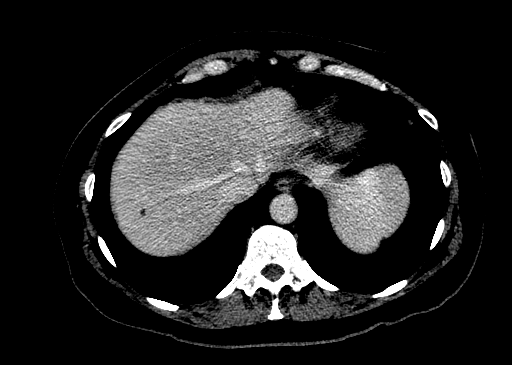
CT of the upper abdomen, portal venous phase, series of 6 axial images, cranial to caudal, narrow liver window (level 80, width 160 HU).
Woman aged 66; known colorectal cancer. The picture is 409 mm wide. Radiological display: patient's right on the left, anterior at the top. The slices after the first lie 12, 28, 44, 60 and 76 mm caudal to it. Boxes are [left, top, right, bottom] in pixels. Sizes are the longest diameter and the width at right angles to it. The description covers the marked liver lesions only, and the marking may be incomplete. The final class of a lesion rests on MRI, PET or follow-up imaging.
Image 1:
A hypoattenuating lesion is seen in the right liver lobe, near the dome; it measures about 0.7 cm on this slice. It is too small to characterize on this CT alone. Position: [140, 208, 146, 216].
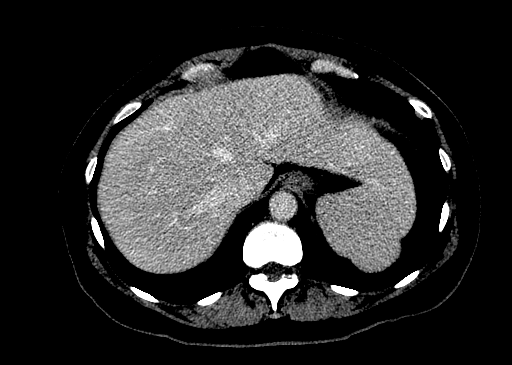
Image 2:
No liver lesion is outlined on this slice. The liver measures about 95 HU.
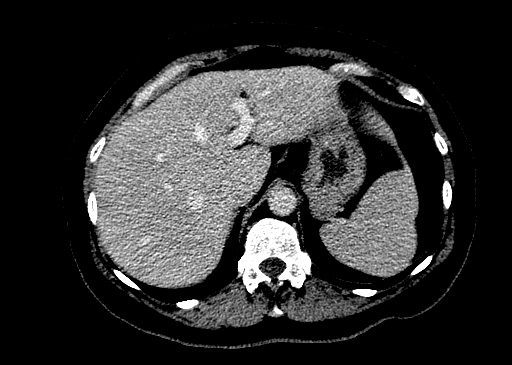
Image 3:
No focal lesion was marked in the liver shown. The liver measures about 95 HU.
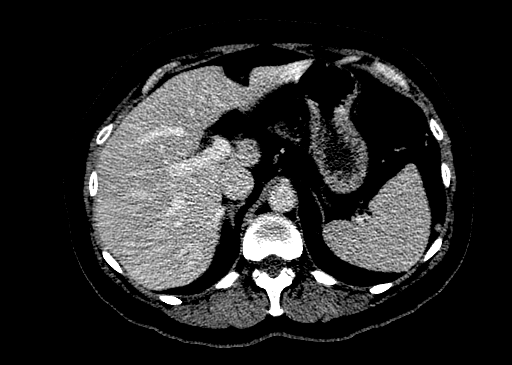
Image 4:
No focal liver lesion is marked on this slice. The liver measures about 100 HU.
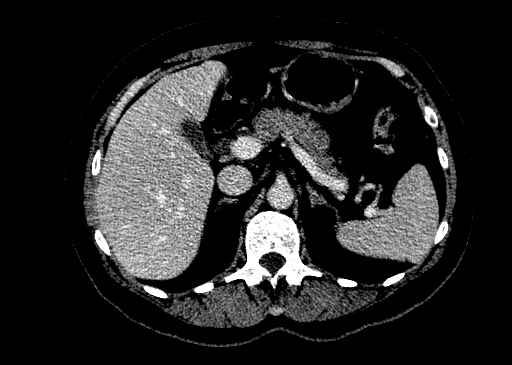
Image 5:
No liver lesion was outlined on this slice. The liver measures about 100 HU.
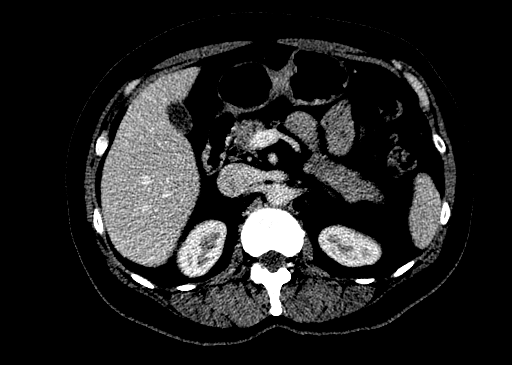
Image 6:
No liver lesion was outlined on this slice. Liver attenuation is about 100 HU.
IMPRESSION: The scan shows one marked liver lesion in the right lobe.
Outcome: It was classed as benign on MRI, PET or follow-up.